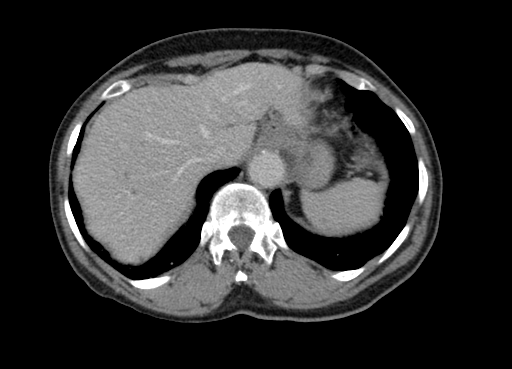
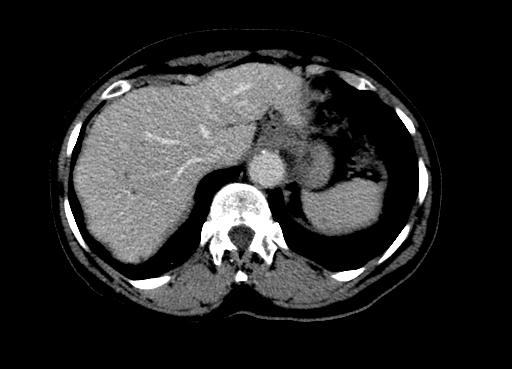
Liver CT with intravenous contrast, portal venous phase, transverse slice through the superior part of the liver, shown in an abdominal window and a narrow liver window.
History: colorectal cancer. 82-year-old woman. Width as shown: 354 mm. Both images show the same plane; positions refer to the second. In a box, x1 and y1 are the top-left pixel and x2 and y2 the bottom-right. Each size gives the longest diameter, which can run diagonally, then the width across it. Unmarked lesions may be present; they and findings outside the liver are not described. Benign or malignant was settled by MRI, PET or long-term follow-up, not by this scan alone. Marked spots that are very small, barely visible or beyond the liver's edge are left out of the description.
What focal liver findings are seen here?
A hypoattenuating lesion is seen in the right liver lobe; it measures about 8 x 4 mm on this slice.
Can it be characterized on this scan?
It is under 1 cm, too small to characterize on CT.
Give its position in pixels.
Its bounding box is x1=123 y1=171 x2=129 y2=180.
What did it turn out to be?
It was classed as benign on MRI, PET or follow-up.